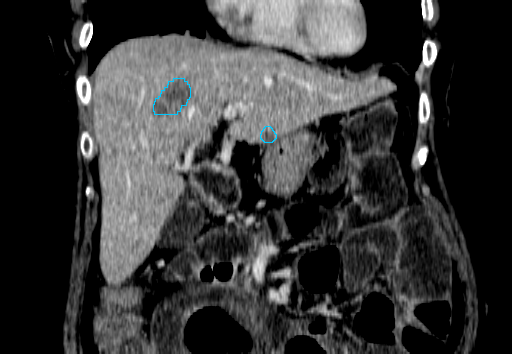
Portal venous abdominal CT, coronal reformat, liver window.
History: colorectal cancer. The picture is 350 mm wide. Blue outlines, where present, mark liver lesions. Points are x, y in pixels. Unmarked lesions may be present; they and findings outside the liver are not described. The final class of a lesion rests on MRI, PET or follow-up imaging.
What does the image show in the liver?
Two focal liver lesions are marked on this plane. (1) Ovoid hypoattenuating mass lesion, 31 x 19 mm, in the liver, at (177, 93). (2) 8 mm hypoattenuating lesion in the left hepatic lobe, at (267, 135). Lesion 2 is under 1 cm, too small to characterize on CT.
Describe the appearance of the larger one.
Lesion 1's attenuation is about 60 HU; the background liver is about 95 HU.
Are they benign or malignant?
Both were malignant.